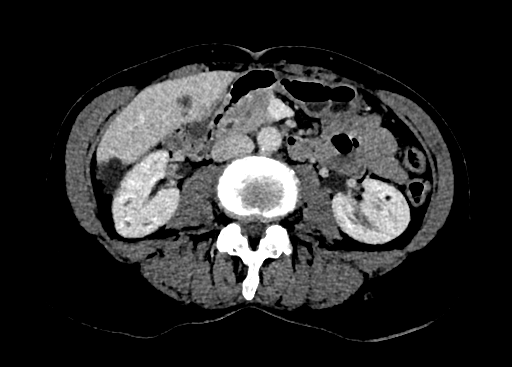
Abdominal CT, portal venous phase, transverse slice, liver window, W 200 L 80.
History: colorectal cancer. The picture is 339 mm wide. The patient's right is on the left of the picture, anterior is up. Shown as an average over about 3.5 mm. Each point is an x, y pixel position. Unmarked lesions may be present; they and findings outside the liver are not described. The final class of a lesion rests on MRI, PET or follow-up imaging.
Findings: Two focal liver lesions are marked on this slice. (1) 26 by 17 mm oval markedly hypoattenuating lesion in the right liver lobe, in its inferior part, subcapsular, at (110, 171). (2) 8 mm hypoattenuating lesion in the liver, with the slice passing through its superior margin, at (185, 100). Lesion 1's attenuation is about 10 HU; the background liver is about 115 HU. It is well circumscribed.
Conclusion: Two liver lesions, the larger 26 mm on this slice.
Outcome: Both were benign.